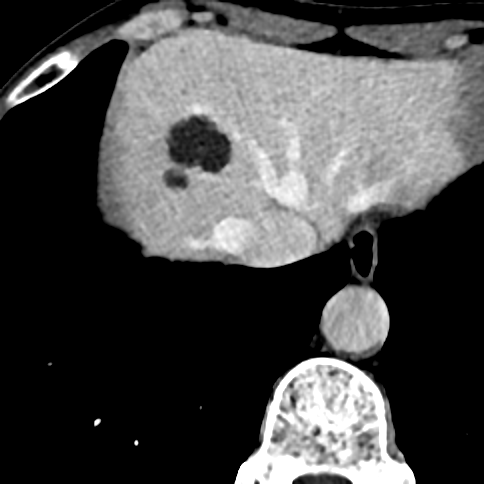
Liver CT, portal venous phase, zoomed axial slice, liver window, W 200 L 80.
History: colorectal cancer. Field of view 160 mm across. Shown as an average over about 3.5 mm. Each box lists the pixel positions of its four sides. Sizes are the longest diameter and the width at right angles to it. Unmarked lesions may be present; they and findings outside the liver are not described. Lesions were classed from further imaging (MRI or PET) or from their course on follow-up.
This slice shows a markedly hypoattenuating lesion of about 26 x 22 mm in the liver. It has about 105 HU lower attenuation than the background liver (10 versus 115 HU). Its margin is well defined. Position: left=166, top=116, right=233, bottom=189. MRI, PET or follow-up imaging showed it to be benign.